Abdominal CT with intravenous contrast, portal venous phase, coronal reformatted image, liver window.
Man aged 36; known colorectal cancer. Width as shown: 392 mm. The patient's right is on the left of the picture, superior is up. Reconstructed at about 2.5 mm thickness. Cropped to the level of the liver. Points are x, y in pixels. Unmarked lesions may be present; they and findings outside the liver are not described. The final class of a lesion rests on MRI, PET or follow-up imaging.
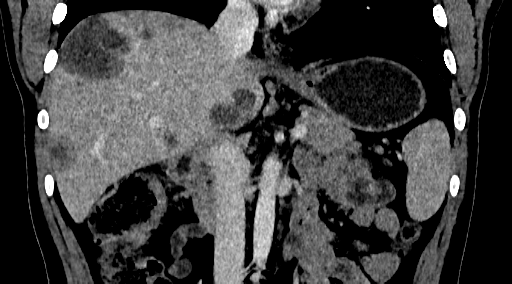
Description: This plane shows six marked areas in the liver. Some of them join outside this plane. (1) Hypoattenuating mass, 56 x 54 mm, in the right hepatic lobe, extending to the liver capsule, at (94, 48). (2) Hypoattenuating lesion, 36 x 25 mm, in the liver, at (244, 104). (3) 29 x 24 mm heterogeneous lesion in the right hepatic lobe, mostly 35 to 65 HU, at (62, 154). (4) Hypoattenuating lesion, 13 x 10 mm, in the right hepatic lobe, at (171, 138). (5) 11 x 10 mm hypoattenuating lesion in the right liver lobe, at (147, 32). (6) Hypoattenuating focal lesion, 5 mm, in the right liver lobe, at (78, 83). Area 1 has about 55 HU lower attenuation than the background liver (30 versus 85 HU).
IMPRESSION: Multiple liver lesions, up to 56 mm here.
Final class: All of them proved malignant.